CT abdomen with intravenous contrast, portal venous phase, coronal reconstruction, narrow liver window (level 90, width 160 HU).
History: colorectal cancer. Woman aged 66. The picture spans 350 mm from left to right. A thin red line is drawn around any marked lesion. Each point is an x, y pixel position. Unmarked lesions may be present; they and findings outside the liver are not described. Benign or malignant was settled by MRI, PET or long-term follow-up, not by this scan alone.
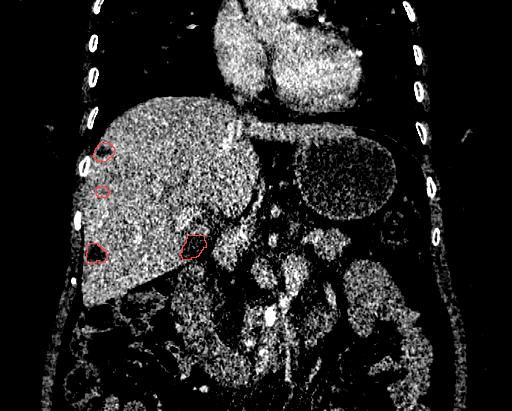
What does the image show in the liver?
Four marked liver lesions are seen on this plane. (1) 20 by 12 mm ovoid markedly hypoattenuating lesion in the liver, subcapsular, at (194, 245). (2) Markedly hypoattenuating focal lesion, 15 by 12 mm, about 5 HU, in the right liver lobe, inferiorly, at (94, 253). (3) 12 by 8 mm hypoattenuating lesion in the right lobe, subcapsular, about 20 HU, at (103, 152). (4) Hypoattenuating lesion, 6 by 4 mm, in the right liver lobe, at (102, 191). Lesion 4 is too small to characterize on this CT alone.
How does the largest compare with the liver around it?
Lesion 1 has about 80 HU lower attenuation than the background liver (10 versus 90 HU). Its margin is well defined.
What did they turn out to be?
MRI, PET or follow-up imaging showed all of them to be benign.